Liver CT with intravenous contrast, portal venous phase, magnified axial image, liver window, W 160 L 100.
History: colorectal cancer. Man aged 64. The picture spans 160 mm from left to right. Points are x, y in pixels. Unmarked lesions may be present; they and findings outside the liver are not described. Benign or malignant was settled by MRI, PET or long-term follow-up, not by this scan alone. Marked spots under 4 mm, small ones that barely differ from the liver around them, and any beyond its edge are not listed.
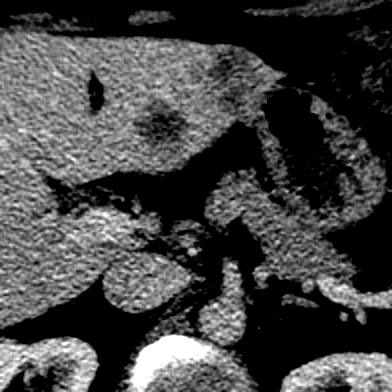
Liver: This slice shows at least two marked liver lesions. (1) 28 by 27 mm rounded hypoattenuating lesion in the left lobe, subcapsular, at (236, 75). (2) 19 by 19 mm hypoattenuating focal lesion in the left lobe, about 50 HU, at (163, 129). Lesion 1's attenuation is about 65 HU; the background liver is about 95 HU.
Summary: Multiple liver lesions in the left lobe, up to 28 mm here.
Outcome: Both were classed as benign on MRI, PET or follow-up.